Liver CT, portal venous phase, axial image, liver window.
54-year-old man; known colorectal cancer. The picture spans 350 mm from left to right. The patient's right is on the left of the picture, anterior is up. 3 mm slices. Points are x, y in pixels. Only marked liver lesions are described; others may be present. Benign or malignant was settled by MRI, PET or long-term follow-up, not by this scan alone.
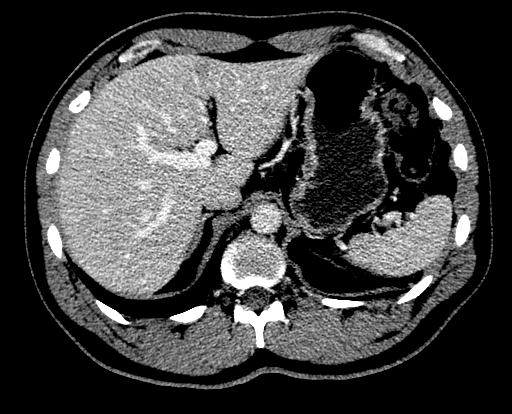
This slice shows an oval mildly hypoattenuating lesion of about 12 by 7 mm in the left hepatic lobe. It measures about 75 HU relative to about 95 HU in the background liver. It lies at (202, 71). It proved benign.